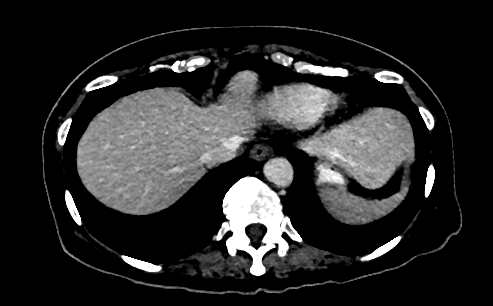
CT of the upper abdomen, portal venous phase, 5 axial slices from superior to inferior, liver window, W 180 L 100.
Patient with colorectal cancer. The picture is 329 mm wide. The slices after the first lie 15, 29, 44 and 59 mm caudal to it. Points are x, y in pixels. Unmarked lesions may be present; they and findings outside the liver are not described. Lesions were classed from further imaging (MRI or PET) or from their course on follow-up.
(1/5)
No liver lesion was outlined on this slice. The liver measures about 110 HU.
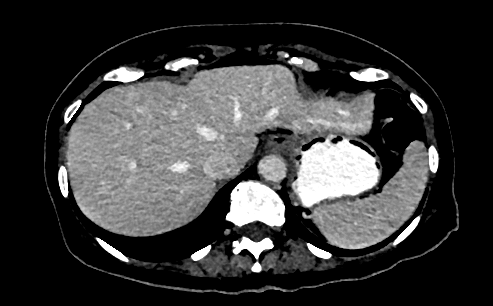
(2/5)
No liver lesion was outlined on this slice. The liver measures about 115 HU.
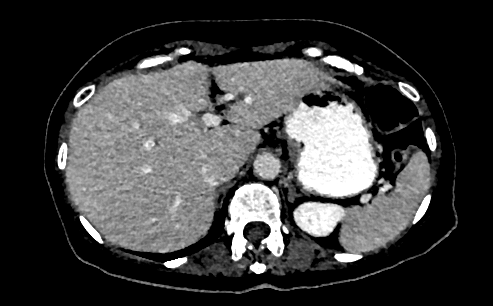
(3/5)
No liver lesion was outlined on this slice. The liver measures about 110 HU.
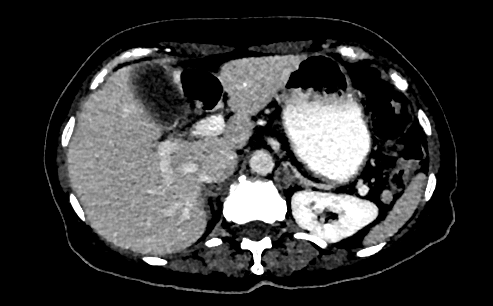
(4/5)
No focal liver lesion is marked on this slice. Liver attenuation is about 115 HU.
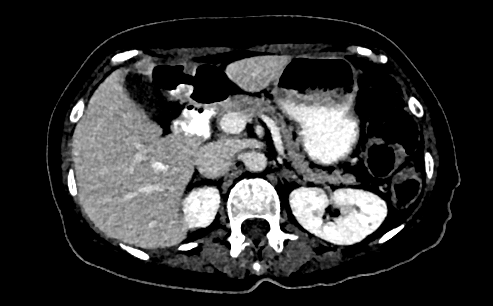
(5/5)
No liver lesion was outlined on this slice. Liver attenuation is about 115 HU.
Conclusion: No liver lesion was marked on any slice.